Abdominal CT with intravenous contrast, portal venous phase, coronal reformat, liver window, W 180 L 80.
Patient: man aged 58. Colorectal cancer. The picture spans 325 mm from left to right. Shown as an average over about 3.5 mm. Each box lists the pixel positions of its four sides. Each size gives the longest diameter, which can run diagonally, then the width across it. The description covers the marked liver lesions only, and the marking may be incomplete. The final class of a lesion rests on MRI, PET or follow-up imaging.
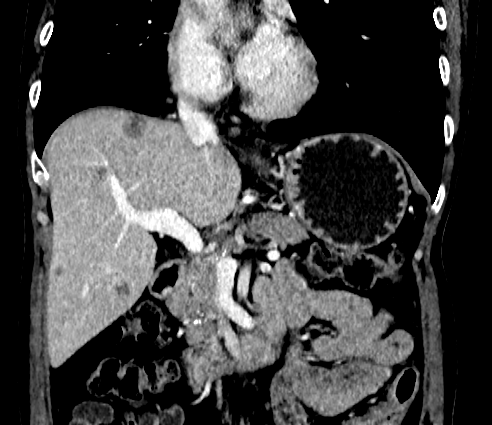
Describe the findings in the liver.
Four marked liver lesions are seen on this plane. (1) Hypoattenuating lesion, 1.8 x 1.5 cm, in the right lobe, subcapsular, within left=122, top=115, right=150, bottom=137. (2) Hypoattenuating lesion, 1.6 x 1.2 cm, about 70 HU, in the right lobe, with the plane passing through its anterior margin, within left=111, top=280, right=133, bottom=299. (3) 1.1 x 1.0 cm hypoattenuating lesion in the right hepatic lobe, about 75 HU, with the plane passing through its anterior margin, within left=95, top=165, right=110, bottom=181. (4) Hypoattenuating focal lesion, 1.1 x 0.7 cm, about 80 HU, in the right hepatic lobe, within left=52, top=264, right=65, bottom=277.
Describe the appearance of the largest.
Lesion 1's attenuation is about 65 HU; the background liver is about 100 HU.
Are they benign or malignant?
All of them proved malignant.